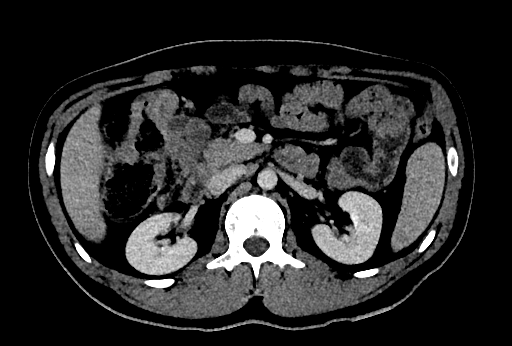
Portal venous CT of the liver, axial slice, liver window, W 200 L 80.
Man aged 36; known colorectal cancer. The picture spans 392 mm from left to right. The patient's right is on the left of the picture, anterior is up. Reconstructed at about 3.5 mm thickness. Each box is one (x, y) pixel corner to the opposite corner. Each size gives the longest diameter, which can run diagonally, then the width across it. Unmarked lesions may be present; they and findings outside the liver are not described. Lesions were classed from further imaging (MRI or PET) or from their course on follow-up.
Description: A nearly isoattenuating lesion is seen in the right hepatic lobe, posteriorly; it measures about 1.1 x 0.7 cm on this slice. This slice passes through the inferior margin of the lesion. Its attenuation is about 70 HU; the background liver is about 80 HU. Its bounding box is (85, 225) to (98, 235).
Conclusion: Nearly isoattenuating lesion of 1.1 cm in the right hepatic lobe.
Outcome: MRI, PET or follow-up imaging showed it to be malignant.